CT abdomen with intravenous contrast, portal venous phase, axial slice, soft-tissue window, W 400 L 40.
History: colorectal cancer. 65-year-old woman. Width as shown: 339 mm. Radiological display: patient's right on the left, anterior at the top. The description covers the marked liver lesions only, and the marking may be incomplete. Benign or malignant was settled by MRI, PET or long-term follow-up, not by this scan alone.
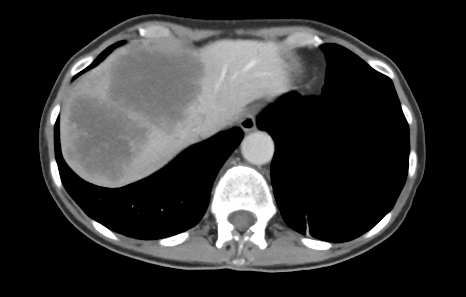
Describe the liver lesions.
Heterogeneous mass lesion mainly in the right lobe, about 117 by 70 mm.
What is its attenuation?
It measures mostly 25 to 50 HU, relative to about 95 HU in the adjacent liver.
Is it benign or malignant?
Malignant lesion.